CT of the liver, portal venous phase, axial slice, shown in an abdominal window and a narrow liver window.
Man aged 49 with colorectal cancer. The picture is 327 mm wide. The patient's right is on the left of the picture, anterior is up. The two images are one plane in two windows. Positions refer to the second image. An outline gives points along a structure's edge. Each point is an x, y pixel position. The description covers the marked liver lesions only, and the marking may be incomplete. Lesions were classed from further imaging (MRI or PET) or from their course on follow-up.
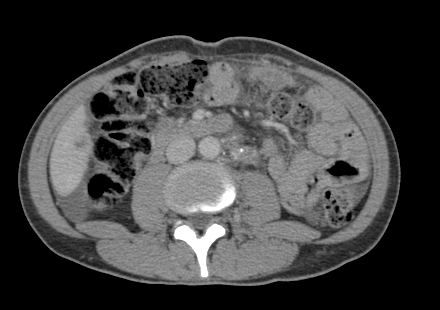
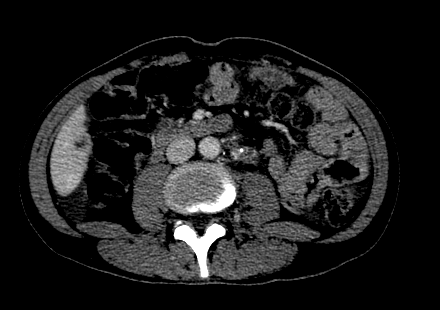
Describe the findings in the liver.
There is a hypoattenuating lesion in the right liver lobe, measuring about 11 x 9 mm.
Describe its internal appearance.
It has about 50 HU lower attenuation than the adjacent liver (50 versus 100 HU).
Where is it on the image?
Its edge follows 80,138 85,138 88,142 86,147 82,149 78,149 74,143 76,139.
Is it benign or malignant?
MRI, PET or follow-up imaging showed it to be malignant.